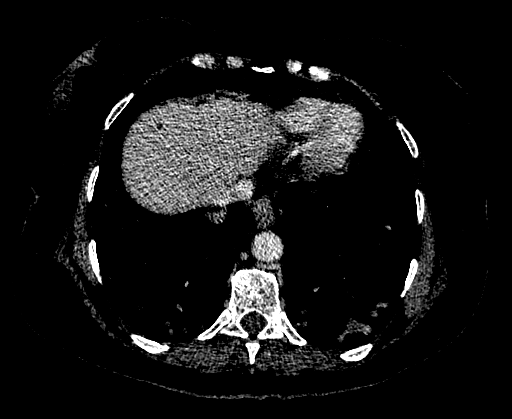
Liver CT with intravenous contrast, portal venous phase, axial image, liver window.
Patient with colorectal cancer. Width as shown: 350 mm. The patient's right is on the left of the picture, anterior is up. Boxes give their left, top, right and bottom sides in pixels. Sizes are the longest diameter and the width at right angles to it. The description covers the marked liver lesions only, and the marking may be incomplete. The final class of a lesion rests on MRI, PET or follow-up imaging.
This slice shows a hypoattenuating lesion of about 0.7 x 0.4 cm in the liver, near the hepatic dome. It is too small to characterize. It lies within left=156, top=121, right=162, bottom=130. On further imaging or long-term follow-up, it proved benign.